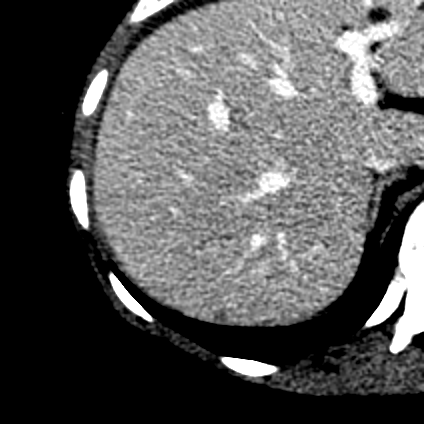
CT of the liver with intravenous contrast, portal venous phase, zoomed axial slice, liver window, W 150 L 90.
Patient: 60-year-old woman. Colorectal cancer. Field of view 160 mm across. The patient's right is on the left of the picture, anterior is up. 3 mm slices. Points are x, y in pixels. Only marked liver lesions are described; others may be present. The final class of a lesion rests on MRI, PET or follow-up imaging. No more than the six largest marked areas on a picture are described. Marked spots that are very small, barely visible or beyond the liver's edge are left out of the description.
- Findings: This slice shows at least two marked liver lesions. (1) 6 mm hypoattenuating lesion in the right lobe, posteriorly, subcapsular, at (220, 315). (2) 6 mm hypoattenuating lesion in the liver, at (378, 16).
- Appearance: They are under 1 cm, too small to characterize on CT.
- Impression: Multiple liver lesions, up to 6 mm here.
- Outcome: Lesion 1 was malignant; lesion 2 was benign. These classes come from MRI, PET or follow-up.